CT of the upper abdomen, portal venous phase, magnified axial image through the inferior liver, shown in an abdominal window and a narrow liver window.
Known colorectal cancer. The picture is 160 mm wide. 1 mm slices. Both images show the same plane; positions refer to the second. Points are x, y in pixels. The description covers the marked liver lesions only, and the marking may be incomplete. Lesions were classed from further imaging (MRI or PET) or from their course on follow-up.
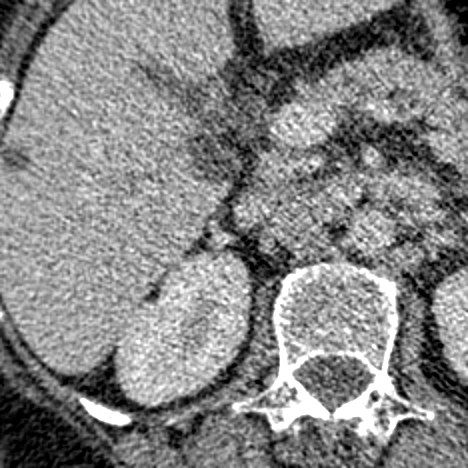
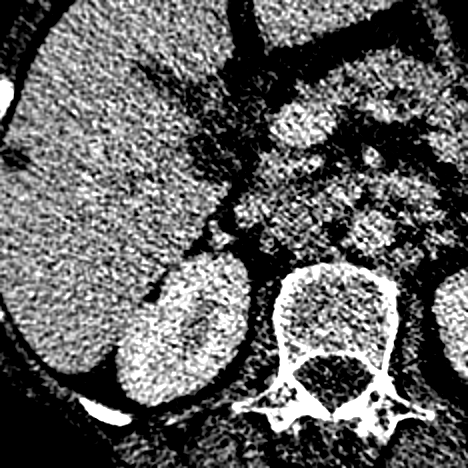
Findings: Two focal liver lesions are marked on this slice. (1) 17 by 13 mm ovoid markedly hypoattenuating lesion in the liver, subcapsular, at (211, 163). (2) 10 by 9 mm round markedly hypoattenuating lesion in the right hepatic lobe, in its inferior part, about 15 HU, at (15, 156). Lesion 1's attenuation is about 10 HU; the background liver is about 90 HU. Its margin is well defined.
IMPRESSION: Two liver lesions, the larger 17 mm on this slice.
Final class: Both proved benign.